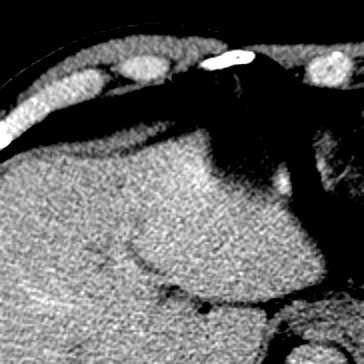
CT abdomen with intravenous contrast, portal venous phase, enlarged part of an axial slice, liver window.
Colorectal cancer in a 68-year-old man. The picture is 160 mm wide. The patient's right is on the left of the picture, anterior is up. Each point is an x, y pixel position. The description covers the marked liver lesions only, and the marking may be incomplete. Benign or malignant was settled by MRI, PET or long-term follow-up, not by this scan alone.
Mildly hypoattenuating focal lesion in the liver, about 0.8 x 0.4 cm. It is too small to characterize. Position: (118, 180). On further imaging or long-term follow-up, it proved benign.